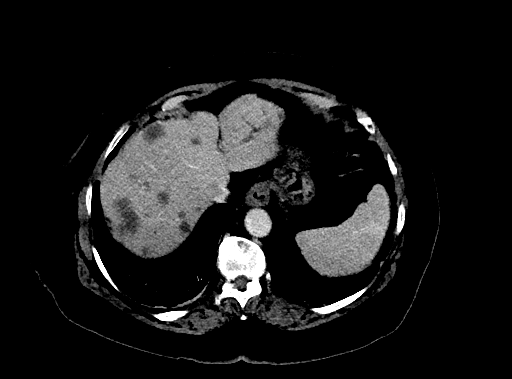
Portal venous abdominal CT, transverse slice, liver window, W 160 L 70.
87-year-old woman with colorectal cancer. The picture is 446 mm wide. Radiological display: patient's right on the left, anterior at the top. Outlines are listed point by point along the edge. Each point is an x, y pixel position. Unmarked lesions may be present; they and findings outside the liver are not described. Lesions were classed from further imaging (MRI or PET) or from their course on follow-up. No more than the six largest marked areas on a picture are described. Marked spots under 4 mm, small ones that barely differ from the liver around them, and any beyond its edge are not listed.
At least seven marked liver lesions are seen on this slice. (1) 3.4 x 2.4 cm hypoattenuating lesion in the right hepatic lobe, outline 121,199 129,200 130,206 139,217 139,227 136,233 122,236 117,231 117,225 119,223 119,215 114,207 114,204 117,200. (2) 1.9 x 1.4 cm hypoattenuating lesion in the liver, about 35 HU, outline 153,124 158,124 162,127 163,135 152,143 150,143 144,138 144,132 149,126. (3) Round markedly hypoattenuating focal lesion, 1.2 x 1.0 cm, about 15 HU, in the right liver lobe, subcapsular, outline 185,222 189,224 190,232 183,235 179,227 182,223. (4) 1.2 x 1.0 cm rounded hypoattenuating lesion in the right lobe, about 35 HU, outline 162,192 165,192 168,194 168,202 164,205 160,203 158,199 158,195. (5) Hypoattenuating focal lesion, 1.0 x 0.8 cm, in the right lobe, outline 144,247 150,248 152,252 147,255 143,254 142,249. (6) 0.9 cm hypoattenuating focal lesion in the liver, outline 194,137 197,137 200,140 200,143 198,145 191,143 191,139. Lesion 1's attenuation is about 35 HU; the background liver is about 75 HU. All of them were classed as malignant on MRI, PET or follow-up.